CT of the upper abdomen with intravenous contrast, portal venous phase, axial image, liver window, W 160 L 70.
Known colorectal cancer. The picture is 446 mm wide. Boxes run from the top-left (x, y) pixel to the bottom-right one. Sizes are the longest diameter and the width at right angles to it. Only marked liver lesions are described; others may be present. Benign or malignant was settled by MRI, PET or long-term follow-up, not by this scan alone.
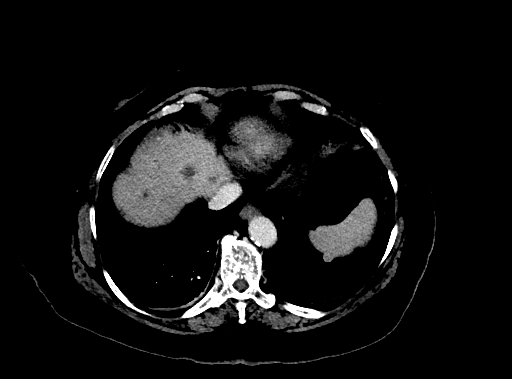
Description: Four focal liver lesions are marked on this slice. (1) Hypoattenuating focal lesion, 1.2 x 1.1 cm, in the liver, within (182, 167) to (195, 178). (2) Oval hypoattenuating lesion, 1.4 x 0.9 cm, in the liver, within (151, 130) to (165, 141). (3) 0.8 cm hypoattenuating focal lesion in the liver, within (208, 175) to (216, 182). (4) Hypoattenuating lesion, 0.5 x 0.3 cm, in the right lobe, with the slice passing through its inferior margin, within (143, 192) to (146, 197). Lesion 3 is too small to characterize on this CT alone. Lesion 1 has about 45 HU lower attenuation than the background liver (35 versus 80 HU).
Impression: Multiple liver lesions, up to 1.4 cm here. All are hypoattenuating to the liver.
Final classification: All of them proved malignant.